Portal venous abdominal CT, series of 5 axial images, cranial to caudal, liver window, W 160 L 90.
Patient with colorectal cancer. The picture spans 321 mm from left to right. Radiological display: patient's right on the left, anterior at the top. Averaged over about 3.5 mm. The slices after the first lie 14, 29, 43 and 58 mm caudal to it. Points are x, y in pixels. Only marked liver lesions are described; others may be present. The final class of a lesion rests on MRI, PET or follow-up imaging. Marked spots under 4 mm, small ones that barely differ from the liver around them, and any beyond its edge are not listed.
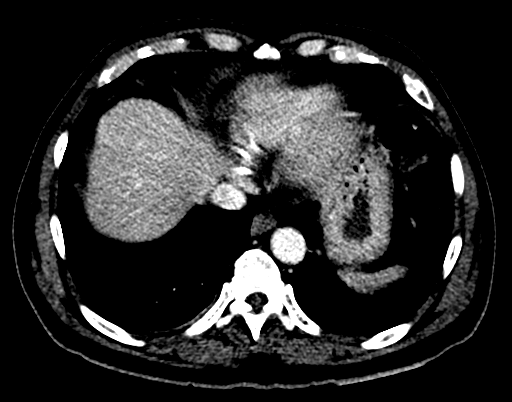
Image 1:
No focal liver lesion is marked on this slice. The liver measures about 110 HU.
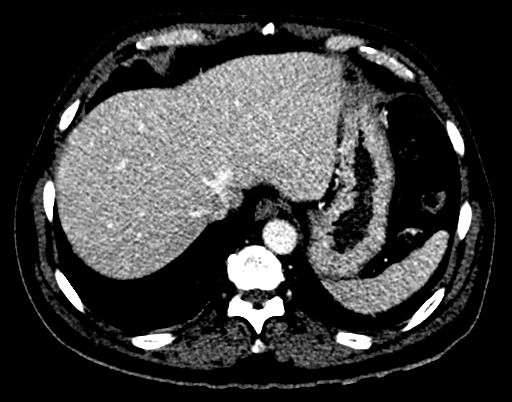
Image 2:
No liver lesion is outlined on this slice. Liver attenuation is about 115 HU.
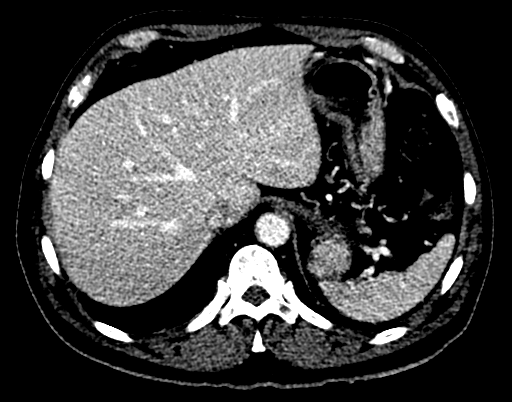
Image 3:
No liver lesion was outlined on this slice. Liver attenuation is about 115 HU.
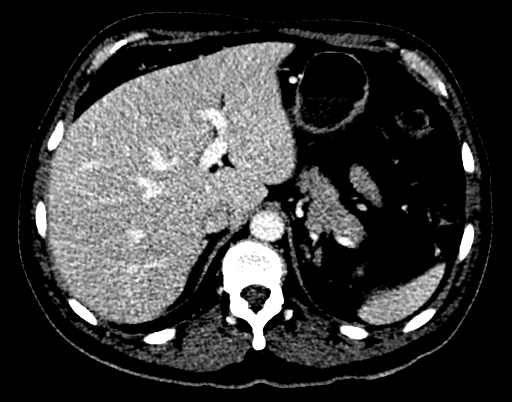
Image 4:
No liver lesion was outlined on this slice. The liver measures about 115 HU.
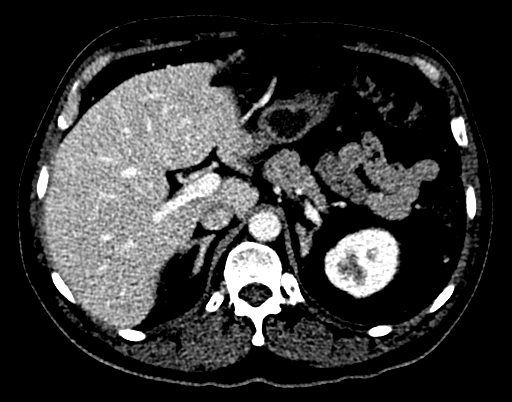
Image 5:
No focal liver lesion is marked on this slice. The liver measures about 115 HU.
Summary: No liver lesion was marked on any slice.